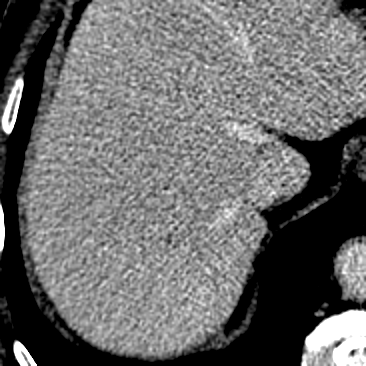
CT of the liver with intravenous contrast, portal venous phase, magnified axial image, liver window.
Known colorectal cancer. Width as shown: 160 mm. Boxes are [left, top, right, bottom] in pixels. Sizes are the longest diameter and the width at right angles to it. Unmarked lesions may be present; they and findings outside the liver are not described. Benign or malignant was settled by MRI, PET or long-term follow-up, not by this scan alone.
Findings: This slice shows a hypoattenuating lesion of about 7 x 5 mm in the right liver lobe. It is under 1 cm, too small to characterize on CT. Position: [166, 232, 177, 245].
Conclusion: Hypoattenuating lesion in the right liver lobe, up to 7 mm here.
Outcome: MRI, PET or follow-up imaging showed it to be benign.